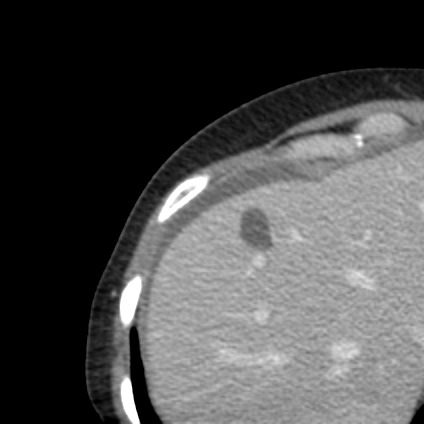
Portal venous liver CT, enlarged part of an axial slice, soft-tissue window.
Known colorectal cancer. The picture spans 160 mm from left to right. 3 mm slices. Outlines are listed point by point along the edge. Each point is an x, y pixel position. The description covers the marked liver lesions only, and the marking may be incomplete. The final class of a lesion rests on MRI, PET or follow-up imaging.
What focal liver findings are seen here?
This slice shows an ovoid markedly hypoattenuating lesion of about 18 x 13 mm in the right liver lobe, anteriorly.
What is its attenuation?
Its attenuation is about 15 HU; the background liver is about 105 HU. It is well defined.
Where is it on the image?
Its outline runs through 250,208 263,210 273,224 273,247 269,251 252,249 240,235 242,214.
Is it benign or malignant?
Benign.